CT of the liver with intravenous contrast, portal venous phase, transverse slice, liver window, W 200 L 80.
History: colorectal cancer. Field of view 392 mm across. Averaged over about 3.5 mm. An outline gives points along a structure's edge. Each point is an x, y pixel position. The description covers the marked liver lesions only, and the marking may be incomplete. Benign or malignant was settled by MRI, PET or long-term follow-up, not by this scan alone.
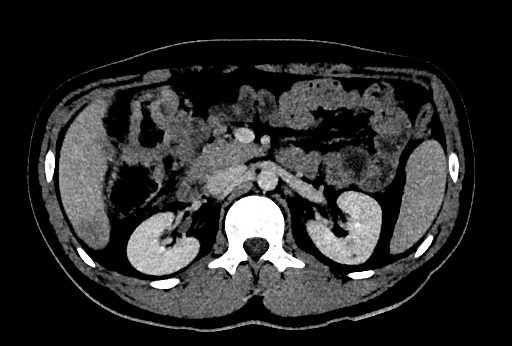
Liver: One marked liver lesion is cut in two separate parts on this slice. (1) Ovoid hypoattenuating lesion, 2.0 x 1.5 cm, in the right lobe, posteriorly, with the slice passing through its inferior margin, outline 93,221 100,222 103,228 103,236 97,241 84,237 78,229 81,223. (2) Ovoid hypoattenuating focal lesion, 1.7 x 1.0 cm, about 55 HU, in the right hepatic lobe, with the slice passing through its inferior margin, outline 102,135 109,138 111,141 113,151 110,154 104,152 96,142 96,139. Part 1's attenuation is about 60 HU; the background liver is about 80 HU.
Outcome: MRI, PET or follow-up imaging showed the lesion to be malignant.